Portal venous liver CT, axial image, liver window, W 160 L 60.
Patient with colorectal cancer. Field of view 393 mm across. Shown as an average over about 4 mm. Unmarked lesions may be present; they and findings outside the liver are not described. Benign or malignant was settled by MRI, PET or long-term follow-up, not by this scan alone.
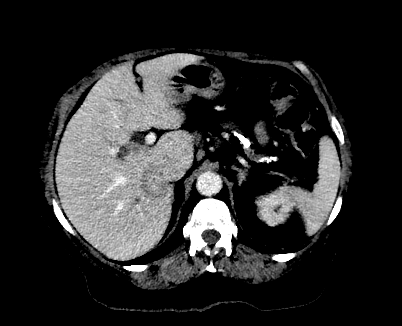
- Findings: A mildly hypoattenuating lesion is seen in the liver; it measures about 34 x 26 mm on this slice.
- Appearance: It measures about 70 HU relative to about 80 HU in the background liver.
- Impression: Mildly hypoattenuating lesion of 34 mm in the liver.
- Outcome: On further imaging or long-term follow-up, it proved benign.